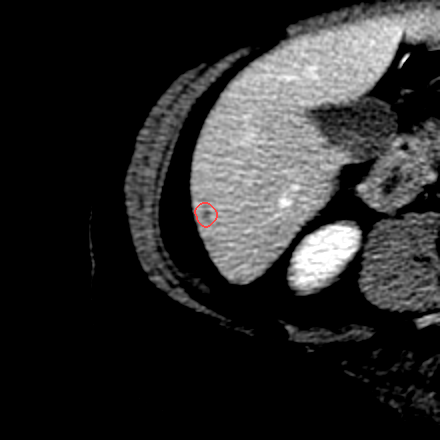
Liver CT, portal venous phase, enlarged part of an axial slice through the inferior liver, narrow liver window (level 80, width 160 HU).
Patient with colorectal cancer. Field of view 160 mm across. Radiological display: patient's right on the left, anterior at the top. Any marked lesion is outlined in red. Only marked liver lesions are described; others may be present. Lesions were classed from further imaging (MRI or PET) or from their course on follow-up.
Findings: There is a hypoattenuating focal lesion in the right hepatic lobe, in its inferior part, measuring about 5 mm. It is too small to characterize on this CT alone.
Conclusion: Hypoattenuating focal lesion of 5 mm in the right hepatic lobe.
Outcome: On further imaging or long-term follow-up, it proved benign.